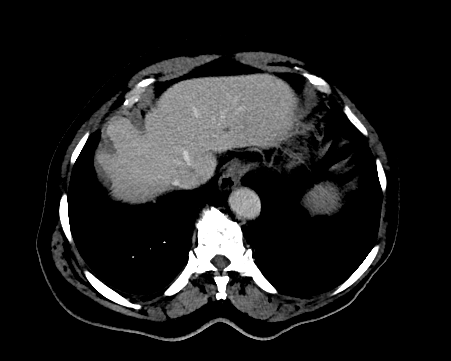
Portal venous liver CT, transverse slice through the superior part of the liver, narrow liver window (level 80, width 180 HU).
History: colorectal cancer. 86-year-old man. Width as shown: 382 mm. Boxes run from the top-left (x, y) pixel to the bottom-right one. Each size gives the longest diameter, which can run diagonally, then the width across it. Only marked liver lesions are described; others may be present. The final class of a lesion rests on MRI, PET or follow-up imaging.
Description: Hypoattenuating lesion in the left lobe, about 3 mm. It is too small to characterize. It lies within (225, 128) to (228, 131).
Summary: Hypoattenuating lesion in the left lobe, 3 mm on this slice.
Outcome: On further imaging or long-term follow-up, it proved benign.